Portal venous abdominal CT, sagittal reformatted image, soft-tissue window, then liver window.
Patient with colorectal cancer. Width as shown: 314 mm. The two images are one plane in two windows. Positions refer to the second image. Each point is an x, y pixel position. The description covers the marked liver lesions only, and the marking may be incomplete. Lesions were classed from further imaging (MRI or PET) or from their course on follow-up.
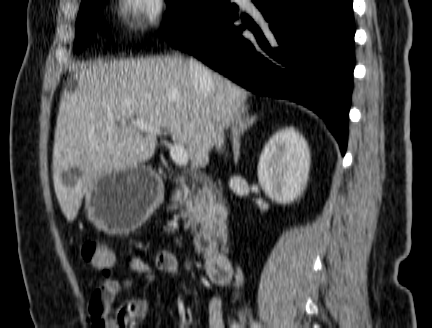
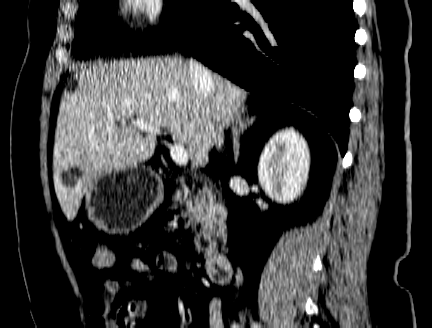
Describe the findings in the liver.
Two focal liver lesions are marked on this plane.
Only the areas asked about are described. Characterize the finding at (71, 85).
Markedly hypoattenuating lesion in the left lobe, subcapsular, about 11 x 10 mm. It measures about 5 HU relative to about 80 HU in the background liver. Its margin is well defined. It was classed as benign.
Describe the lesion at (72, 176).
Ovoid markedly hypoattenuating lesion in the left lobe, about 18 x 13 mm. It has about 65 HU lower attenuation than the background liver (20 versus 85 HU). Its margin is well defined. It proved benign.